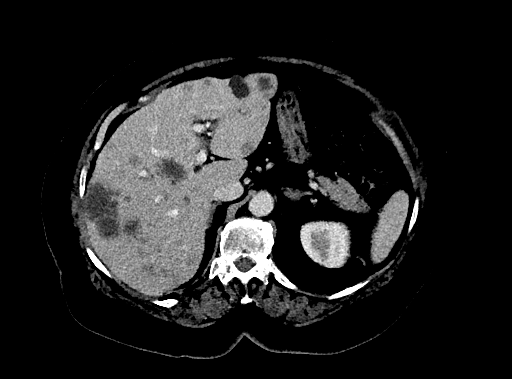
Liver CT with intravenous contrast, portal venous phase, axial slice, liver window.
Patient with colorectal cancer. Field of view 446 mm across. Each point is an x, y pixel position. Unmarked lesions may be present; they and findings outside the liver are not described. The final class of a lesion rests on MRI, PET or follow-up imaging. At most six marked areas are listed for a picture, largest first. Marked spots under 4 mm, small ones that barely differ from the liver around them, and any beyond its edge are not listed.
{"findings": "At least ten marked areas are seen in the liver on this slice. Areas 1 and 5 are parts of one outlined lesion. (1) Hypoattenuating lesion, 59 by 37 mm, in the right hepatic lobe, at (101, 208). (2) 27 by 22 mm hypoattenuating focal lesion in the liver, at (169, 168). (3) Oval markedly hypoattenuating lesion, 21 by 14 mm, in the left lobe, subcapsular, at (239, 87). (4) Rounded hypoattenuating lesion, 14 by 13 mm, in the left liver lobe, at (264, 84). (5) 9 mm hypoattenuating lesion in the right liver lobe, at (134, 160). (6) Hypoattenuating lesion, 8 mm, in the left hepatic lobe, at (247, 147).", "appearance": "Area 1 has about 50 HU lower attenuation than the background liver (30 versus 80 HU).", "impression": "Multiple liver lesions in both lobes, up to 59 mm here. All are hypoattenuating to the liver.", "outcome": "Malignant: areas 1, 4, 5 and 6. Benign: areas 2 and 3."}